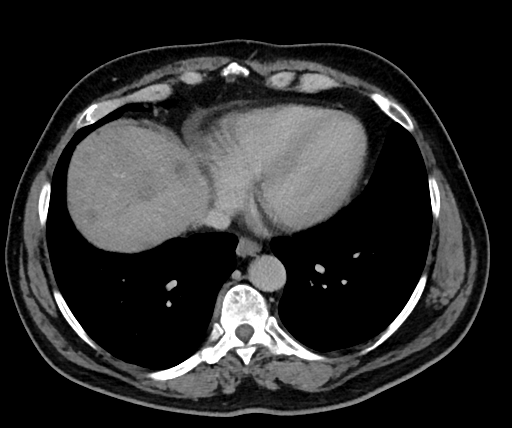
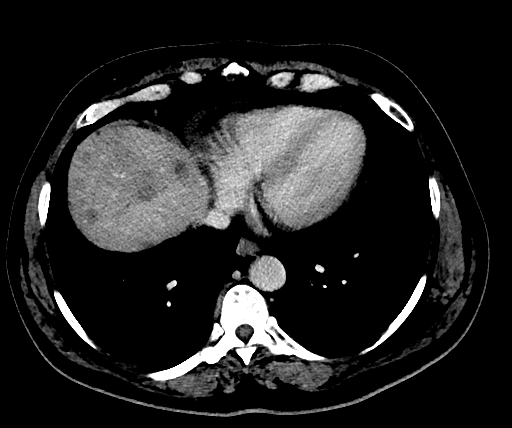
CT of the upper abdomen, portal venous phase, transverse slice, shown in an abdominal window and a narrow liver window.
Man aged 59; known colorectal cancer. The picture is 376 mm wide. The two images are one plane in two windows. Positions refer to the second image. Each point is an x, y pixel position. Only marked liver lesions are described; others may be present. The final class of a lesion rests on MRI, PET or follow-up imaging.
FINDINGS: Four focal liver lesions are marked on this slice. (1) 2.6 x 2.0 cm mildly hypoattenuating lesion in the liver, at (151, 184). (2) 1.4 x 1.0 cm oval hypoattenuating lesion in the liver, about 40 HU, at (180, 170). (3) Mildly hypoattenuating lesion, 1.3 x 1.0 cm, about 55 HU, in the right hepatic lobe, at (91, 215). (4) Ovoid mildly hypoattenuating focal lesion, 1.1 x 0.8 cm, about 60 HU, in the right hepatic lobe, at (85, 157). Lesion 1 measures about 65 HU relative to about 75 HU in the background liver.
Summary: Multiple liver lesions, up to 2.6 cm here. All are hypoattenuating to the liver.
Final class: All of them proved malignant.